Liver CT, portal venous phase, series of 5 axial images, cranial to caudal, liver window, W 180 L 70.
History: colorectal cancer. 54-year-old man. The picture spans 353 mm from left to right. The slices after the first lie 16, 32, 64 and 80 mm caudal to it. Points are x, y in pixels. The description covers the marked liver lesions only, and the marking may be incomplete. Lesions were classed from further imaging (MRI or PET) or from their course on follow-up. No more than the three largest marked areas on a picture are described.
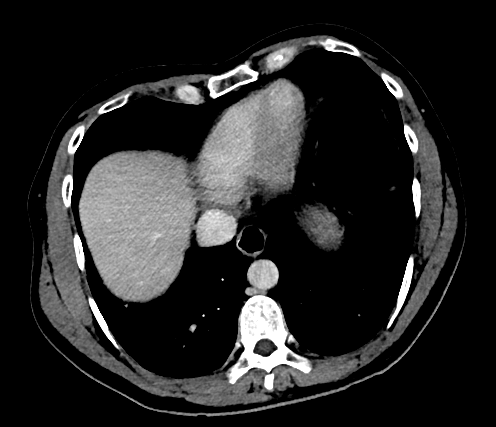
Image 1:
No focal lesion was marked in the liver shown. Liver attenuation is about 95 HU.
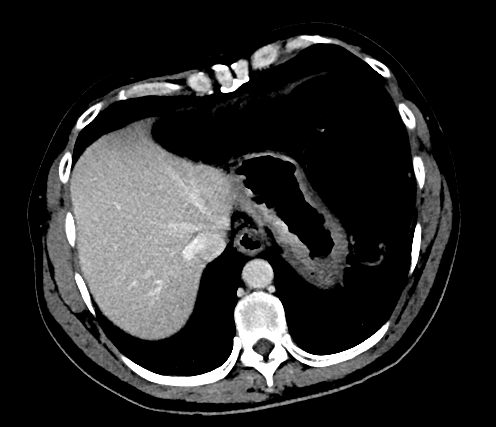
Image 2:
No liver lesion was outlined on this slice. The liver measures about 100 HU.
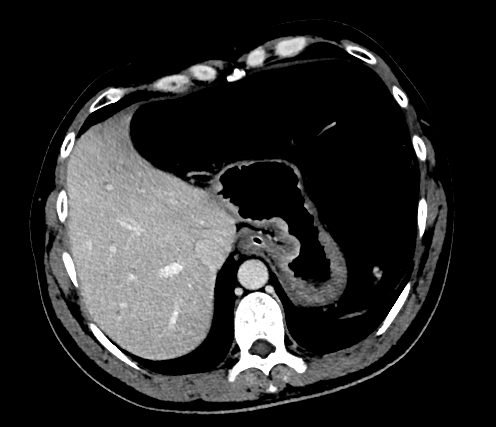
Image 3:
No focal liver lesion is marked on this slice. Liver attenuation is about 100 HU.
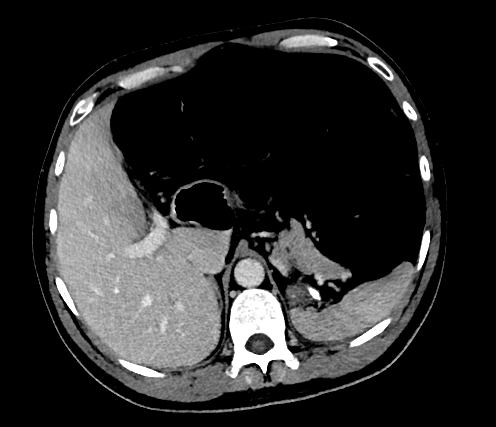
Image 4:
No focal liver lesion is marked on this slice. The liver measures about 95 HU.
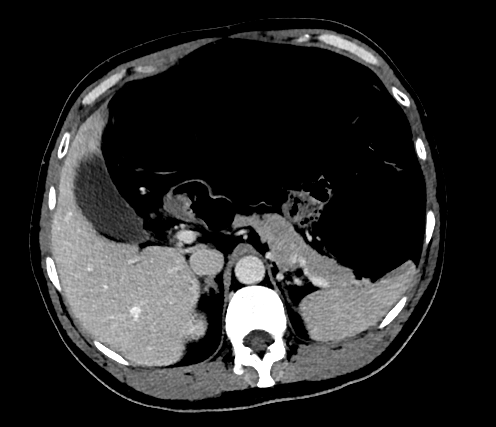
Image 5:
No liver lesion was outlined on this slice. Liver attenuation is about 95 HU.
Impression: No liver lesion was marked on any slice.